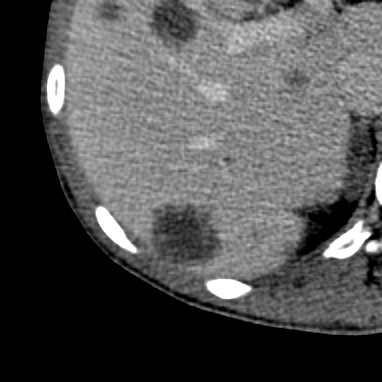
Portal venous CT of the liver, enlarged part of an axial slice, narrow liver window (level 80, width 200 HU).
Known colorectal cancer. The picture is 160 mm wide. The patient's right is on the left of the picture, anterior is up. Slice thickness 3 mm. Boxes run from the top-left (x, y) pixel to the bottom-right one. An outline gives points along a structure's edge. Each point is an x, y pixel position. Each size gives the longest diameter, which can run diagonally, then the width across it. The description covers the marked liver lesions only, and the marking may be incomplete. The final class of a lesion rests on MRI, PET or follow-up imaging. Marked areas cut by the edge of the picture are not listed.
FINDINGS: At least three marked liver lesions are seen on this slice. (1) Round hypoattenuating lesion, 30 by 29 mm, in the right liver lobe, outline 174,206 191,206 213,214 213,223 219,238 219,251 213,259 182,267 160,259 154,251 152,236 156,218 160,212. (2) Hypoattenuating focal lesion, 11 by 10 mm, about 55 HU, in the right hepatic lobe, outline 290,68 301,68 307,74 309,81 303,91 292,91 286,85 284,76. (3) 6 mm hypoattenuating focal lesion in the right hepatic lobe, with the slice passing through its inferior margin, within (106, 4) to (117, 17). Lesion 1 has about 55 HU lower attenuation than the background liver (30 versus 85 HU).
Conclusion: Multiple liver lesions in the right lobe, up to 30 mm here. All are hypoattenuating to the liver.
Outcome: All of them proved malignant.